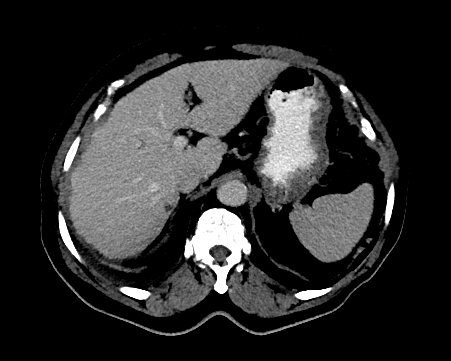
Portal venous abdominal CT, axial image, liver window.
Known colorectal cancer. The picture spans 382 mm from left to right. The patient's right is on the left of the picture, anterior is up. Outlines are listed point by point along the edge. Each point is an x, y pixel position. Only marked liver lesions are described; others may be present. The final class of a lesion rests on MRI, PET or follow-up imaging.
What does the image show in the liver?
Hypoattenuating focal lesion in the right lobe, about 8 mm.
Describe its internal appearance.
It is too small to characterize on this CT alone.
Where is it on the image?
Its edge follows (167, 204) (170, 204) (173, 206) (173, 209) (170, 212) (165, 211) (165, 206).
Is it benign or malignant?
MRI, PET or follow-up imaging showed it to be benign.